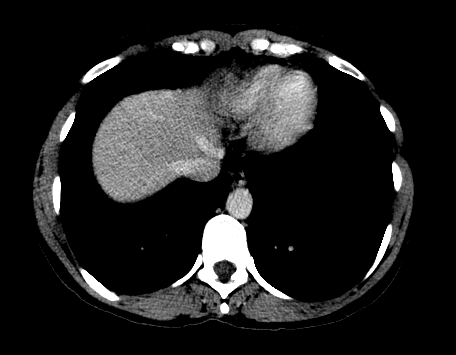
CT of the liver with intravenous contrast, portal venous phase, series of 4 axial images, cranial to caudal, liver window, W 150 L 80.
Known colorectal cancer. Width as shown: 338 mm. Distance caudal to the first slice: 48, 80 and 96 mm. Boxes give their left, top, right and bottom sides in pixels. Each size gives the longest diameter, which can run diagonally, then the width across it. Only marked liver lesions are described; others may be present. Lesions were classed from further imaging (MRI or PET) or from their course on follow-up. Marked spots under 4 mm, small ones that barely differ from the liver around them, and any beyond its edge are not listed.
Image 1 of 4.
No liver lesion is outlined on this slice. The liver measures about 90 HU.
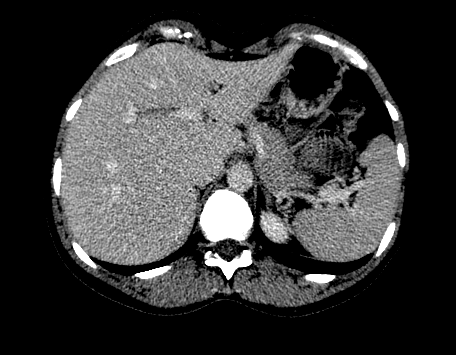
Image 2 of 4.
No liver lesion was outlined on this slice. The liver measures about 90 HU.
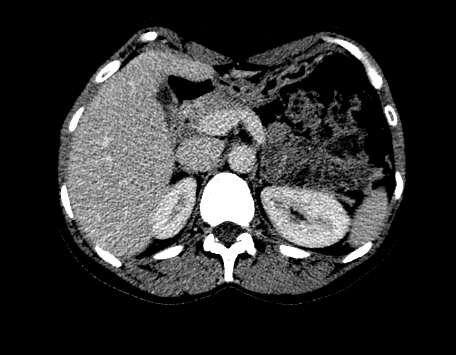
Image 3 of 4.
No focal liver lesion is marked on this slice. Liver attenuation is about 95 HU.
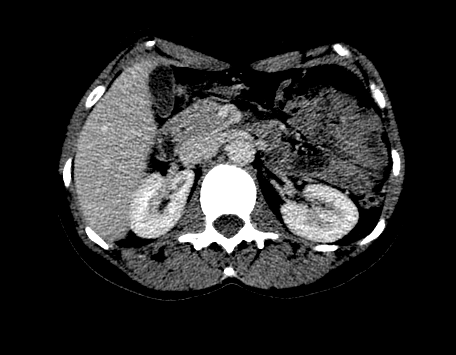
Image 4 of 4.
No liver lesion is outlined on this slice. Liver attenuation is about 95 HU.
Conclusion: No liver lesion was marked on any slice.